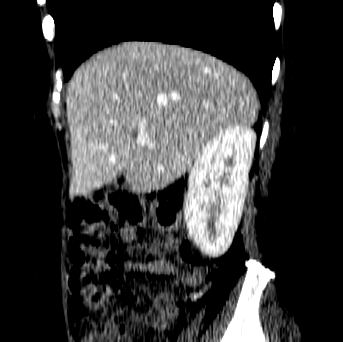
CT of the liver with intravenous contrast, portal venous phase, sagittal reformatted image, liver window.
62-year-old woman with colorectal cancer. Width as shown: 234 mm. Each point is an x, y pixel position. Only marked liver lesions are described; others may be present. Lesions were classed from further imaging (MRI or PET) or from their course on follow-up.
- Findings: No liver lesion was outlined on this plane. Liver attenuation is about 115 HU.